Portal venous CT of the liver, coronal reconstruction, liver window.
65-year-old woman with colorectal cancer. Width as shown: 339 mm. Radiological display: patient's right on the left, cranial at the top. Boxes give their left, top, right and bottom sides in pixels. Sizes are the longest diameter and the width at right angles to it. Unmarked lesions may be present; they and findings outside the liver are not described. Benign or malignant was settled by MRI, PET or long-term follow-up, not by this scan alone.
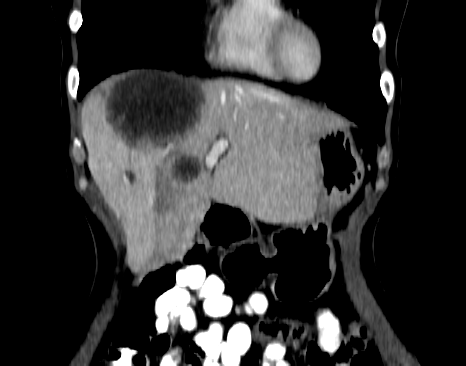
Description: This plane shows two marked areas that are joined on neighboring planes. (1) Heterogeneous lesion, 73 by 64 mm, in the liver, extending to the liver capsule, within left=110, top=66, right=205, bottom=148. (2) Heterogeneous lesion, 29 by 26 mm, mostly 35 to 75 HU, in the liver, within left=165, top=149, right=202, bottom=183. Part 1's attenuation varies from about 20 to 50 HU, relative to about 110 HU in the background liver.
Outcome: On further imaging or long-term follow-up, the lesion proved malignant.